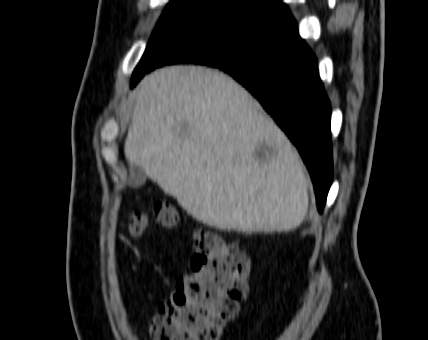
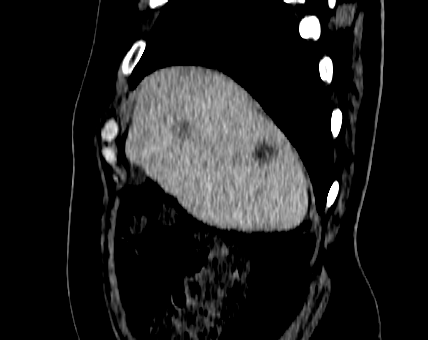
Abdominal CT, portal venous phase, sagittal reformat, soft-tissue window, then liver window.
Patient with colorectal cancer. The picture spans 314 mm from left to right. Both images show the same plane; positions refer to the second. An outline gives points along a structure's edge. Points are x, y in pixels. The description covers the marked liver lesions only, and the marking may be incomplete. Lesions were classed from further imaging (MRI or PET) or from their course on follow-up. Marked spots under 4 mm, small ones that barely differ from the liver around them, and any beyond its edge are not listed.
Description: This plane shows at least two marked liver lesions. (1) 20 by 18 mm hypoattenuating focal lesion in the right lobe, posteriorly, outline 255,142 266,142 267,144 274,144 274,146 277,148 277,153 273,155 272,162 267,162 266,165 257,165 256,162 252,162 252,157 256,156 252,154. (2) Hypoattenuating lesion, 24 by 15 mm, about 50 HU, in the right lobe, outline 179,120 186,120 189,128 193,129 189,131 191,137 202,137 177,138 176,135 170,135 170,131 174,131 175,128 178,127. Lesion 1 has about 40 HU lower attenuation than the background liver (40 versus 80 HU).
Conclusion: Multiple liver lesions in the right lobe, up to 24 mm here.
Result of further work-up: Both proved malignant.